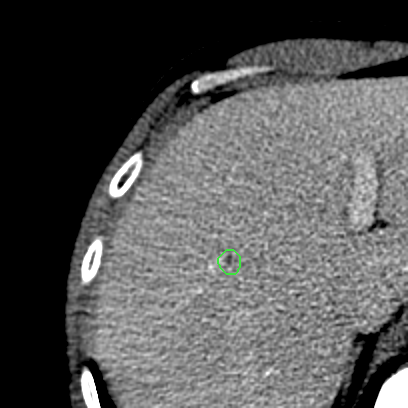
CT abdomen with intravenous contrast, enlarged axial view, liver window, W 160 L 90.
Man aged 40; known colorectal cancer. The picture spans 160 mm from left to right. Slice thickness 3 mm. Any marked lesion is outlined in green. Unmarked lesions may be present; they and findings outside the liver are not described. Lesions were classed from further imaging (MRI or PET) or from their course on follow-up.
Findings: A hypoattenuating lesion is seen in the right hepatic lobe; it measures about 6 mm on this slice. It is under 1 cm, too small to characterize on CT.
Conclusion: Hypoattenuating lesion in the right hepatic lobe, 6 mm on this slice.
Outcome: On further imaging or long-term follow-up, it proved benign.